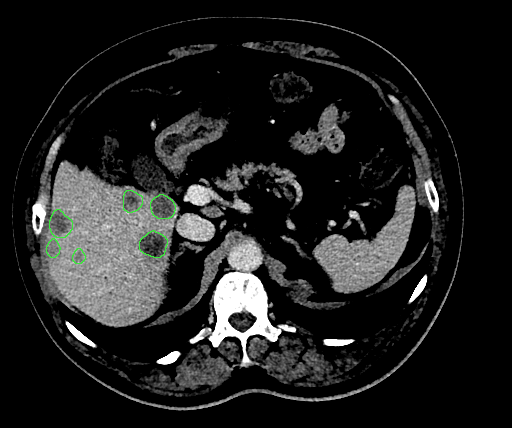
CT of the liver with intravenous contrast, portal venous phase, axial slice, liver window.
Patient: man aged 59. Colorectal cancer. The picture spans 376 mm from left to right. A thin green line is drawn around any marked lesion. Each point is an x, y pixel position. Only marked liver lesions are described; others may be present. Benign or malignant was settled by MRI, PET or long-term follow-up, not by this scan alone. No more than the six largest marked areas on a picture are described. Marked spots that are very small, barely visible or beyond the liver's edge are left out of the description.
Liver: This slice shows at least five marked areas in the liver. Areas 3 and 4 are parts of one outlined lesion. (1) 20 x 18 mm rounded hypoattenuating lesion in the right hepatic lobe, at (154, 244). (2) Hypoattenuating lesion, 20 x 16 mm, in the right lobe, at (60, 225). (3) 18 x 16 mm round hypoattenuating lesion in the liver, at (162, 207). (4) 15 x 14 mm round hypoattenuating focal lesion in the right hepatic lobe, at (132, 201). (5) 7 mm hypoattenuating lesion in the right hepatic lobe, posteriorly, at (78, 257). Area 5 is too small to characterize. Area 1 measures about 30 HU relative to about 80 HU in the background liver.
Summary: Multiple liver lesions, up to 20 mm here. All are hypoattenuating to the liver.
Outcome: All of them were classed as malignant on MRI, PET or follow-up.